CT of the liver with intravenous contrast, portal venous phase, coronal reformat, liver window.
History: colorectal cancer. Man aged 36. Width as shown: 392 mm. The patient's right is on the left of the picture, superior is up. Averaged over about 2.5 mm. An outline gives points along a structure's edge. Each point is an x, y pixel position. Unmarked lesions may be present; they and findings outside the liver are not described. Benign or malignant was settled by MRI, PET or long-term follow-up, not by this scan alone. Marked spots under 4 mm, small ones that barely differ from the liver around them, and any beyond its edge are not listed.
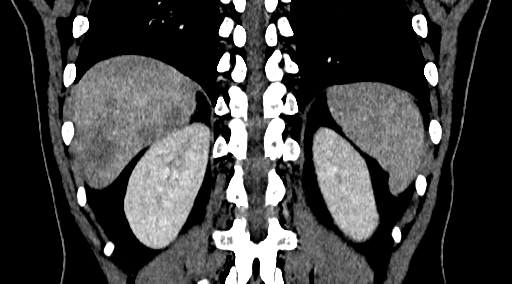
Description: At least three marked liver lesions are seen on this plane. (1) 54 x 28 mm hypoattenuating lesion in the right lobe, outline 108,113 111,113 111,117 115,121 108,127 107,134 114,136 117,141 117,153 113,164 106,168 100,176 88,179 87,176 80,175 80,150 83,148 85,136 90,129 94,125 102,125 104,121 101,118. (2) Ovoid hypoattenuating lesion, 20 x 13 mm, about 60 HU, in the right hepatic lobe, outline 174,105 178,105 179,107 181,107 182,118 177,126 166,128 165,126 163,126 163,122 165,120 164,114. (3) 14 x 7 mm mildly hypoattenuating lesion in the right liver lobe, about 65 HU, with the plane passing through its anterior margin, outline 150,125 155,125 155,128 151,134 140,134 140,130 143,127 149,127. Lesion 1 has about 20 HU lower attenuation than the background liver (60 versus 80 HU).
Conclusion: Multiple liver lesions in the right lobe, up to 54 mm here. All are hypoattenuating to the liver.
Outcome: MRI, PET or follow-up imaging showed all of them to be malignant.